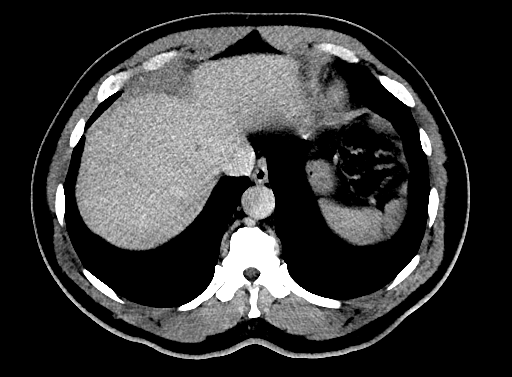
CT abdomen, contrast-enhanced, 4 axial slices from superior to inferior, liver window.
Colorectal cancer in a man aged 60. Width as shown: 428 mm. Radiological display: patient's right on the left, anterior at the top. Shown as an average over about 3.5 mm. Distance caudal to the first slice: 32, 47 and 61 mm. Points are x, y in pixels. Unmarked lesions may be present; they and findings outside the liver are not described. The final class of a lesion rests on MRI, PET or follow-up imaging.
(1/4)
A hypoattenuating lesion is seen in the liver; it measures about 8 mm on this slice. It is too small to characterize on this CT alone. Location on the image: (198, 147).
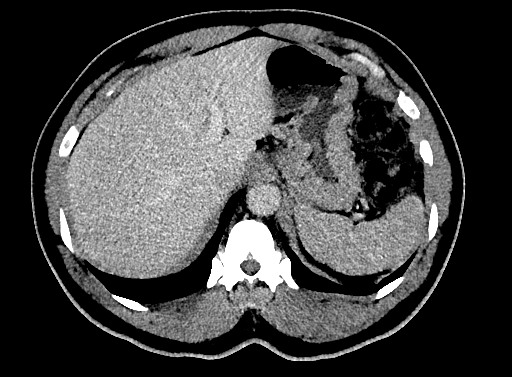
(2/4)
No liver lesion is outlined on this slice.
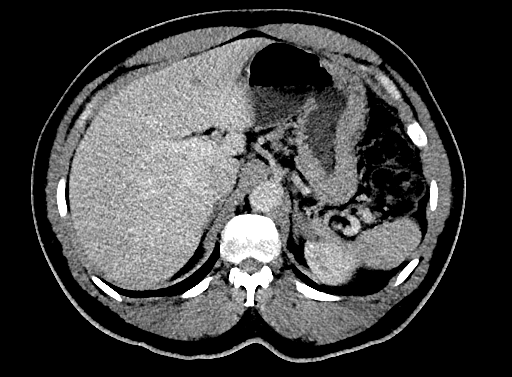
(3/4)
No focal lesion was marked in the liver shown.
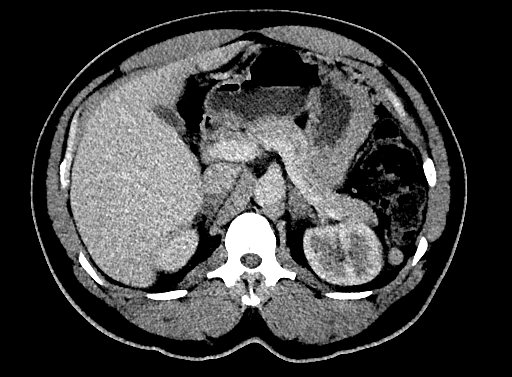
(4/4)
No liver lesion was outlined on this slice.
Summary: One liver lesion is marked in the scan.
Outcome: On further imaging or long-term follow-up, it proved benign.